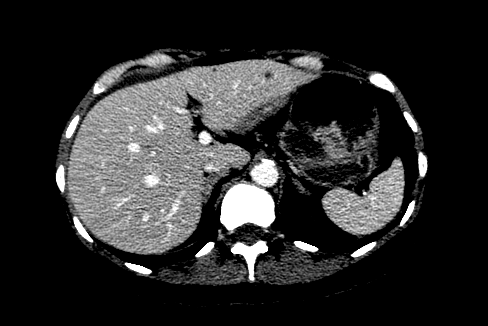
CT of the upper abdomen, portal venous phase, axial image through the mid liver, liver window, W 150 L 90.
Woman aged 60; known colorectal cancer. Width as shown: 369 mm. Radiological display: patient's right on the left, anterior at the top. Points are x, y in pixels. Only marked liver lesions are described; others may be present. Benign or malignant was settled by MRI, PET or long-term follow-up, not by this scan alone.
This slice shows a hypoattenuating focal lesion of about 8 mm in the left liver lobe. It is under 1 cm, too small to characterize on CT. Position: (269, 75). On further imaging or long-term follow-up, it proved benign.